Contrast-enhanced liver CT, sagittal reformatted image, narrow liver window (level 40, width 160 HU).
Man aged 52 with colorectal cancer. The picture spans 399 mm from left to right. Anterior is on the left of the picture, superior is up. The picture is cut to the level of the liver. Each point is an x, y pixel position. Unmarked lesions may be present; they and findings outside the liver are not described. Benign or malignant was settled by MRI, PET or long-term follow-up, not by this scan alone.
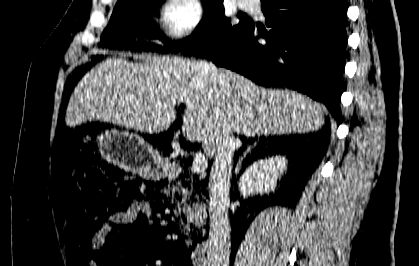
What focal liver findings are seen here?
A hypoattenuating focal lesion is seen in the liver; it measures about 10 x 6 mm on this plane.
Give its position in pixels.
Position: (188, 78).
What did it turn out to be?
It was classed as benign on MRI, PET or follow-up.